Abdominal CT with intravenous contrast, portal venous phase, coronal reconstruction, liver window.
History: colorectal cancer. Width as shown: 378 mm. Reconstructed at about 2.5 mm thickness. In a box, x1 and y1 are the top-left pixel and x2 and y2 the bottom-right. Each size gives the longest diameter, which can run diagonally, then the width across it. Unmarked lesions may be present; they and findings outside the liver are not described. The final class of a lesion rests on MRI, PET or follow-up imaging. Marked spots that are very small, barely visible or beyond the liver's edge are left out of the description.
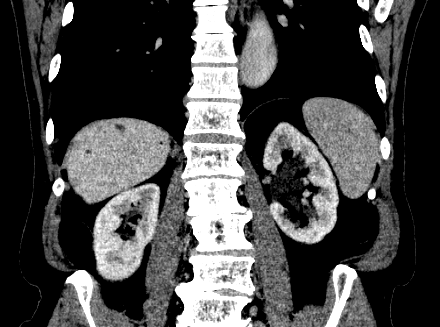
An oval hypoattenuating lesion is seen in the right liver lobe; it measures about 1.0 x 0.7 cm on this plane. Its attenuation is about 95 HU; the background liver is about 145 HU. Its bounding box is x1=115 y1=121 x2=125 y2=130. It proved to be benign.